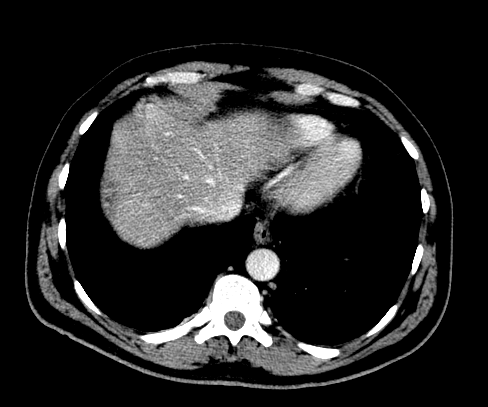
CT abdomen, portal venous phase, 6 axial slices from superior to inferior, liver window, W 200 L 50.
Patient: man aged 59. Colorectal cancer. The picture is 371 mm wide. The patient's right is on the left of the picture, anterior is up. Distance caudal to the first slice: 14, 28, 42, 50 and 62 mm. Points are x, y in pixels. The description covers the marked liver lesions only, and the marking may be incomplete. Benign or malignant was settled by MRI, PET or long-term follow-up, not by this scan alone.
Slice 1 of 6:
No liver lesion was outlined on this slice. Liver attenuation is about 70 HU.
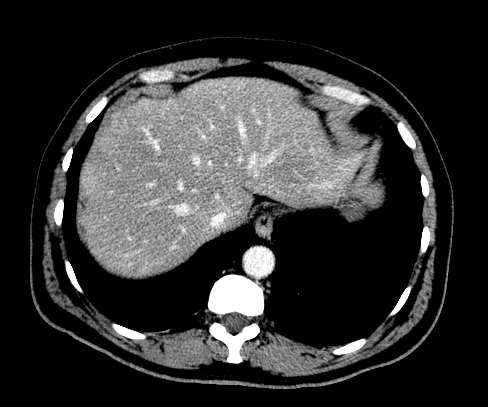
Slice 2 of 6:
No liver lesion is outlined on this slice. Liver attenuation is about 70 HU.
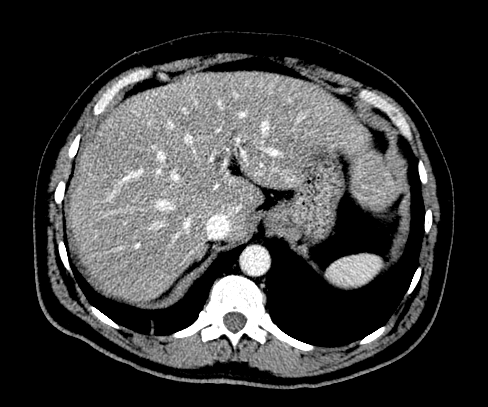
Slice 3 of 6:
No focal liver lesion is marked on this slice. Liver attenuation is about 70 HU.
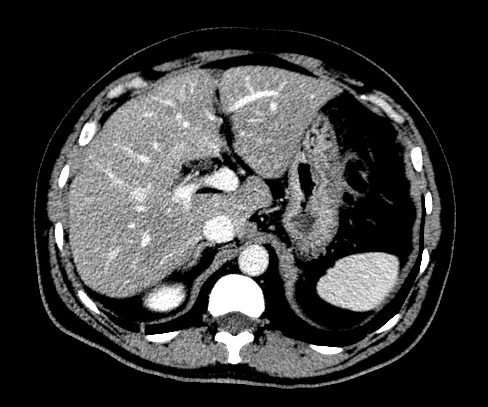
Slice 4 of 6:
This slice shows an oval hypoattenuating lesion of about 10 x 7 mm in the left lobe, subcapsular. Its attenuation is about 25 HU; the background liver is about 70 HU. Position: (217, 74).
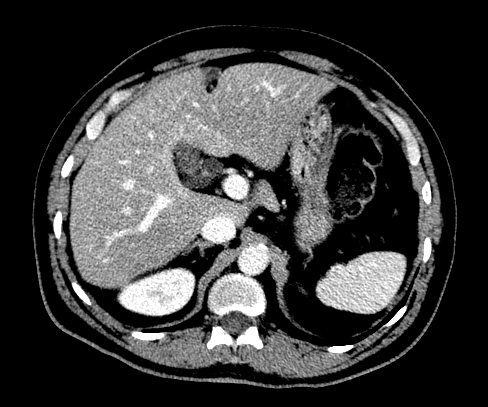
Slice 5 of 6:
Markedly hypoattenuating lesion in the left hepatic lobe, subcapsular, about 12 x 10 mm. It measures about 10 HU relative to about 70 HU in the background liver. Position: (210, 73).
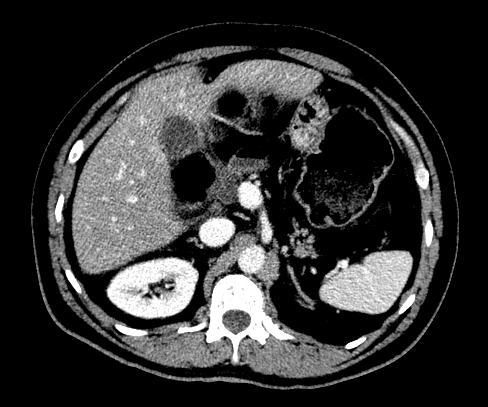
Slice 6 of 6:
A hypoattenuating lesion is seen in the left hepatic lobe, subcapsular; it measures about 6 mm on this slice. This is a slice through the inferior margin of the lesion. Position: (201, 70).
IMPRESSION: One liver lesion is marked in the scan in the left lobe. It has a longest axial diameter of 15 mm over all slices and a craniocaudal extent of 24 mm; its volume is about 1.5 mL.
Outcome: It was classed as benign on MRI, PET or follow-up.